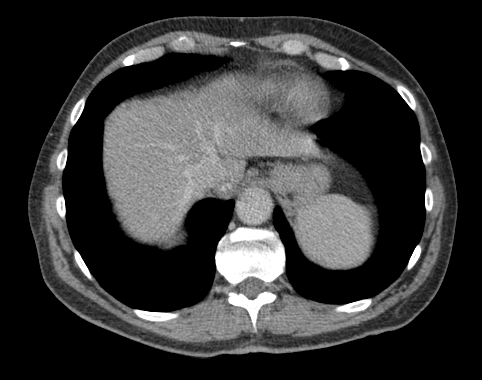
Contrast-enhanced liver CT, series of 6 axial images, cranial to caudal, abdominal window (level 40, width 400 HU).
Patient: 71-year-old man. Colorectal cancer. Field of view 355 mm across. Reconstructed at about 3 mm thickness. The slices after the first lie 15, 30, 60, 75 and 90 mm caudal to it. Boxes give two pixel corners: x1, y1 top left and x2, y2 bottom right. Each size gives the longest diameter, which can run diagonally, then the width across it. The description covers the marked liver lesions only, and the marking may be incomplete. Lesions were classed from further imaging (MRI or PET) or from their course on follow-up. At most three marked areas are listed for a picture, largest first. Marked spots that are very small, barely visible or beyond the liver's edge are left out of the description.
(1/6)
No liver lesion was outlined on this slice.
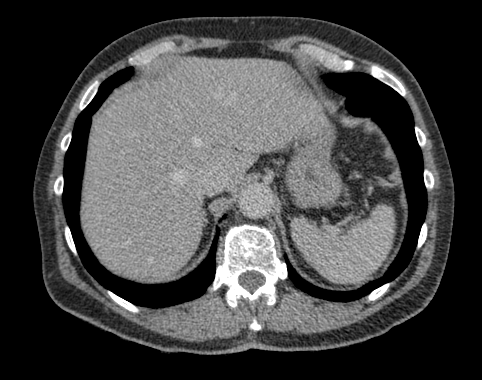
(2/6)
No focal lesion was marked in the liver shown.
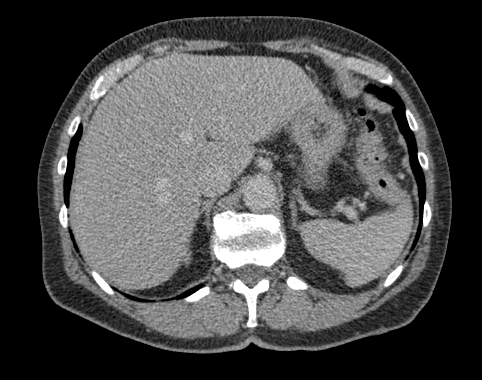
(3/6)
No liver lesion was outlined on this slice.
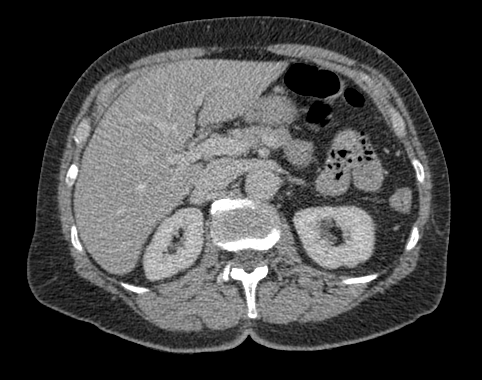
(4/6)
No liver lesion is outlined on this slice.
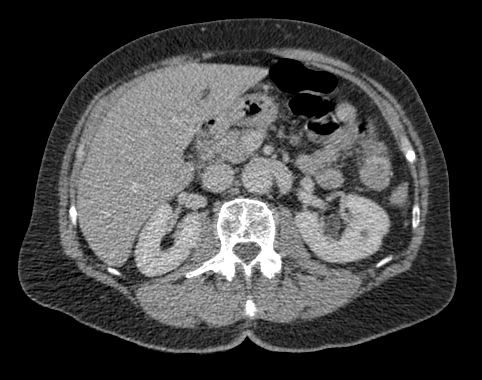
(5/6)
No liver lesion was outlined on this slice.
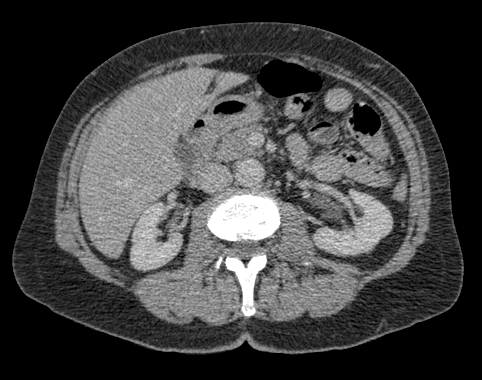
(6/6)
No liver lesion was outlined on this slice.
IMPRESSION: No focal liver lesion, benign or malignant, was marked in this scan.